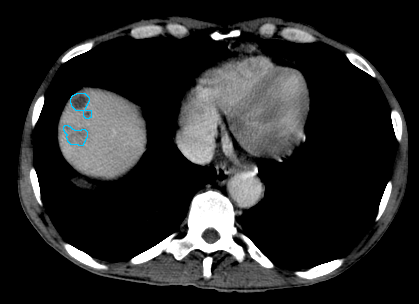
Portal venous CT of the liver, axial slice, narrow liver window (level 80, width 200 HU).
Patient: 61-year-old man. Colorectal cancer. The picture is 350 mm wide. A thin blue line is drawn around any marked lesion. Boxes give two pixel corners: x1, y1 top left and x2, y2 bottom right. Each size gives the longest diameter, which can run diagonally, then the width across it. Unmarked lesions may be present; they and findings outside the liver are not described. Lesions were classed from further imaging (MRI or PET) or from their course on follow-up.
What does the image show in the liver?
Three marked liver lesions are seen on this slice.
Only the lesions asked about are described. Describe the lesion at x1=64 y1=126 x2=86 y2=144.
Mildly hypoattenuating lesion in the right lobe, about 2.1 x 1.3 cm. Its attenuation is about 80 HU; the background liver is about 100 HU. It was classed as malignant.
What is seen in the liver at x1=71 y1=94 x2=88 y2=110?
Round hypoattenuating focal lesion in the right liver lobe, subcapsular, about 1.5 x 1.4 cm. It measures about 35 HU relative to about 95 HU in the background liver. Its margin is well defined. It was classed as malignant.
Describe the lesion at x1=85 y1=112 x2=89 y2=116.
Hypoattenuating lesion in the right liver lobe, about 0.5 cm. It is too small to characterize on this CT alone. It was classed as malignant on MRI, PET or follow-up.